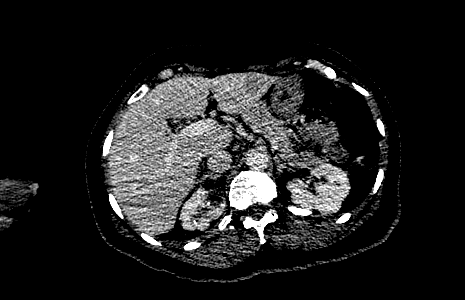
Liver CT with intravenous contrast, portal venous phase, three planes through one lesion, liver window.
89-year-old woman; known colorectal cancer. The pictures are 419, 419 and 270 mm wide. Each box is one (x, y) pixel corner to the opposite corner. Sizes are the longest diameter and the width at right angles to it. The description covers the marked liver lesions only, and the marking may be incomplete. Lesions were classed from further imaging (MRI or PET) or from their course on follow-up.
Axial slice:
A mildly hypoattenuating focal lesion is seen in the left lobe; it measures about 29 x 23 mm on this slice. It measures about 85 HU relative to about 95 HU in the background liver. It lies within (243, 72) to (270, 97).
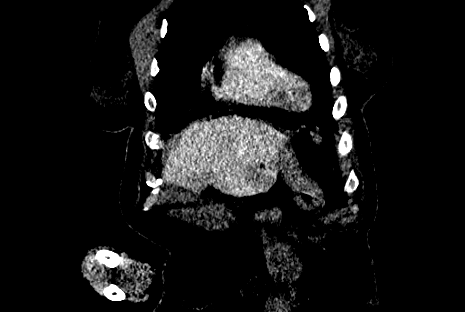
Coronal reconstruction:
30 x 22 mm. It lies within (244, 163) to (273, 189).
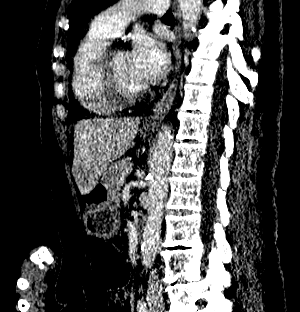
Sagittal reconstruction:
26 x 24 mm. Location on the image: (73, 163) to (96, 189).
Conclusion: Over all its slices, the lesion spans 32 mm transverse, 26 mm anteroposterior and 24 mm craniocaudal, volume about 5.9 mL.
Outcome: MRI, PET or follow-up imaging showed it to be malignant.